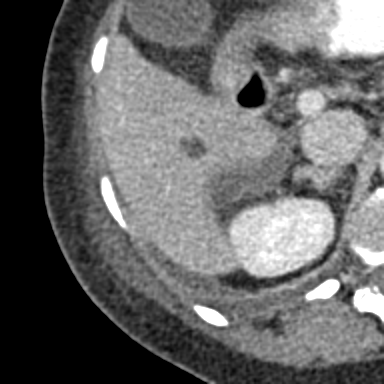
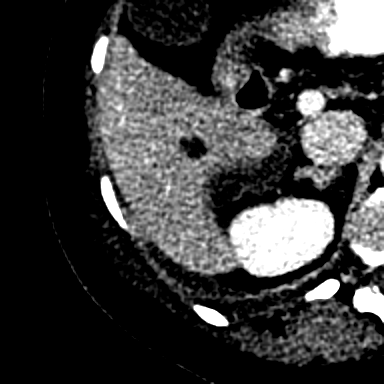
Abdominal CT, contrast-enhanced, zoomed axial slice, shown in an abdominal window and a narrow liver window.
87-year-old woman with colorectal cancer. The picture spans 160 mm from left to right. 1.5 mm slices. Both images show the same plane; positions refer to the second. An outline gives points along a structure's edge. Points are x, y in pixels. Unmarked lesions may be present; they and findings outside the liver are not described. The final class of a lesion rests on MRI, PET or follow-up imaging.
There is a hypoattenuating lesion in the right lobe, in its inferior part, measuring about 15 by 10 mm. Its attenuation is about 10 HU; the background liver is about 90 HU. It is well circumscribed. Outline: 184,130 190,134 192,132 199,134 205,142 207,153 190,159 186,150 176,141 176,134. It proved to be benign.